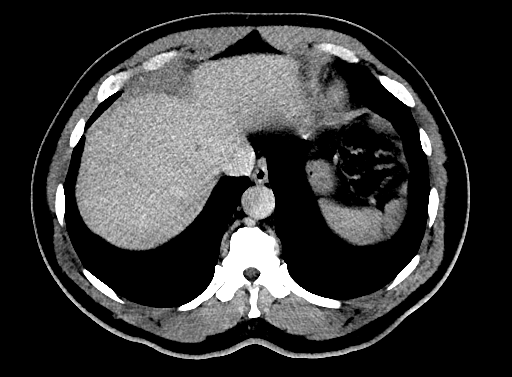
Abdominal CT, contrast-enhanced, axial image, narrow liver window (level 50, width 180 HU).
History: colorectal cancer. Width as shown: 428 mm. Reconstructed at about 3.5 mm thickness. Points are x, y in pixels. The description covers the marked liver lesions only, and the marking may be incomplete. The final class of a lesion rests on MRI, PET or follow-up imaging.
Liver: A hypoattenuating lesion is seen in the liver; it measures about 8 mm on this slice. It is under 1 cm, too small to characterize on CT. It lies at (198, 147).
Conclusion: Hypoattenuating lesion in the liver, 8 mm on this slice.
Outcome: It was classed as benign on MRI, PET or follow-up.